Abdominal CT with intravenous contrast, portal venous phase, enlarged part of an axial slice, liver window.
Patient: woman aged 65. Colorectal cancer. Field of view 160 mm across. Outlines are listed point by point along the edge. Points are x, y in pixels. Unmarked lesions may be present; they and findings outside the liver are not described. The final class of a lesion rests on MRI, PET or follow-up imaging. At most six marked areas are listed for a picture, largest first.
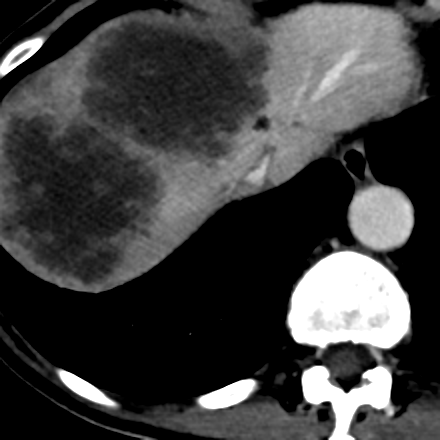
This slice shows two marked liver lesions. (1) 119 x 68 mm hypoattenuating lesion mostly in the right hepatic lobe, outline 218,10 261,26 269,46 263,115 217,167 122,139 159,178 135,243 93,283 40,263 6,227 14,209 4,157 10,124 43,120 62,132 95,126 86,109 90,64 116,28. (2) Hypoattenuating lesion, 6 mm, in the liver, outline 260,116 267,118 269,125 267,129 256,131 252,126. Lesion 2 is too small to characterize on this CT alone. Lesion 1 measures about 30 HU relative to about 95 HU in the adjacent liver. Malignant: lesion 1. Benign: lesion 2.